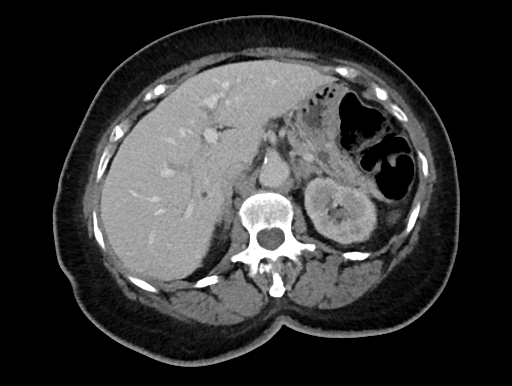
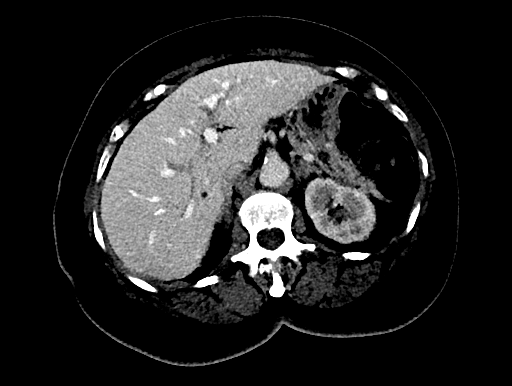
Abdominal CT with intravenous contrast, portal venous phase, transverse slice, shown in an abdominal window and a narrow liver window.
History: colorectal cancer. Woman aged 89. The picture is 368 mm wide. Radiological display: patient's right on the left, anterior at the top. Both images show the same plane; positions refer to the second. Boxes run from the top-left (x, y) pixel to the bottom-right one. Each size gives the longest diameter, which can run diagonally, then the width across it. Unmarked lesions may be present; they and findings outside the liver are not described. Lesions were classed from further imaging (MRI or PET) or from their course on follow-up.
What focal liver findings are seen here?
There is a hypoattenuating lesion in the right lobe, measuring about 6 mm.
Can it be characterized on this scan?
It is too small to characterize.
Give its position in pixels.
It lies within (200, 191) to (207, 198).
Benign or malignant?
MRI, PET or follow-up imaging showed it to be benign.